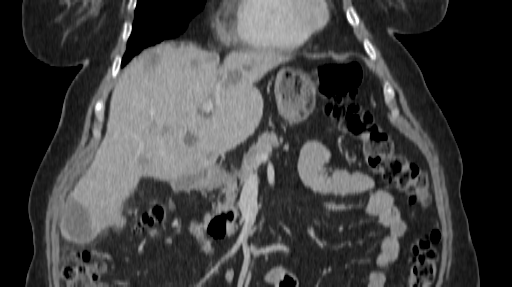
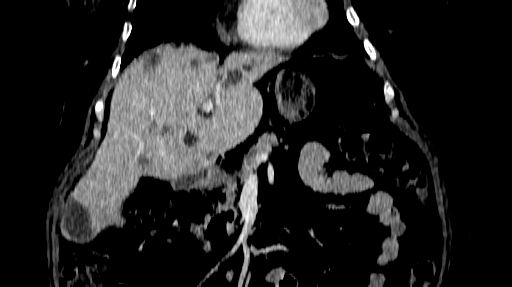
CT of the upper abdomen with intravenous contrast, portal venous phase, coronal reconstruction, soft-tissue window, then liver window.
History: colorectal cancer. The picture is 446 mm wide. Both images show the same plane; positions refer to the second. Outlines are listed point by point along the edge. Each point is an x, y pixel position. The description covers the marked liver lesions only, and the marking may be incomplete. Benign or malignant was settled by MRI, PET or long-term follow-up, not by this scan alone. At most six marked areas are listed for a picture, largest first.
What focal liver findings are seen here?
Ten focal liver lesions are marked on this plane. (1) Hypoattenuating mass, 44 x 29 mm, in the right lobe, subcapsular, outline 69,195 74,195 78,202 87,205 86,210 89,211 92,231 94,232 90,240 74,242 72,238 67,237 70,235 62,228 64,219 61,214 65,207 68,206. (2) 22 x 15 mm ovoid heterogeneous lesion in the left hepatic lobe, mostly 35 to 65 HU, outline 227,69 241,69 242,71 241,79 239,79 236,84 231,84 230,86 222,86 220,73 224,73. (3) Ovoid hypoattenuating lesion, 18 x 12 mm, about 40 HU, in the liver, outline 152,51 157,51 158,53 161,53 162,56 157,66 153,66 152,68 149,68 148,66 145,66 145,60 147,59 149,53 151,53. (4) 13 x 10 mm markedly hypoattenuating focal lesion in the liver, about 20 HU, with the plane passing through its anterior margin, outline 187,131 191,131 195,135 196,139 194,144 186,144 185,135. (5) 10 x 9 mm hypoattenuating focal lesion in the liver, about 45 HU, outline 193,57 199,57 199,59 201,60 199,66 191,66 190,60 192,60. (6) 10 x 8 mm hypoattenuating lesion in the right hepatic lobe, about 45 HU, outline 141,156 148,156 150,158 150,162 148,164 142,164 140,162.
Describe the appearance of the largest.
Lesion 1 has about 60 HU lower attenuation than the background liver (25 versus 85 HU).
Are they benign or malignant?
Malignant: lesions 1, 2, 3, 5 and 6. Benign: lesion 4.